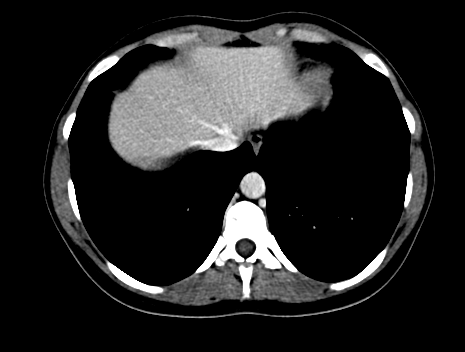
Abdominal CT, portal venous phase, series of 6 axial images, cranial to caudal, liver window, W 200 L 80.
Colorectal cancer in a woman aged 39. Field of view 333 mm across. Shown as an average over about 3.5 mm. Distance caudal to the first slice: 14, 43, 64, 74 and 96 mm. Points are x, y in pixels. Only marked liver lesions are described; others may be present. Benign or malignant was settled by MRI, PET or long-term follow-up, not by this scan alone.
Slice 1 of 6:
No focal lesion was marked in the liver shown.
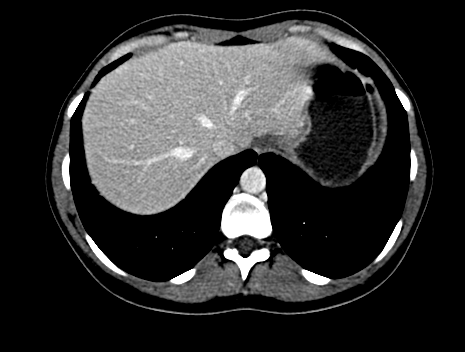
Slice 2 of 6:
No focal liver lesion is marked on this slice.
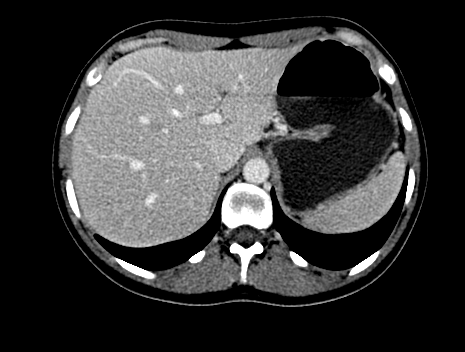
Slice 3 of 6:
No focal lesion was marked in the liver shown.
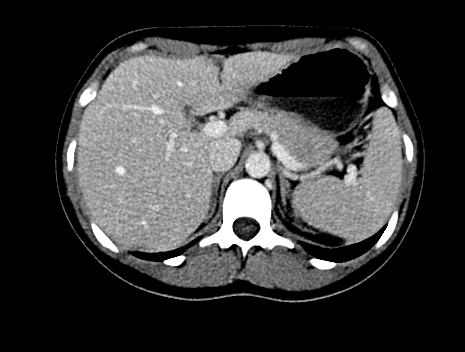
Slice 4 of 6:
A hypoattenuating focal lesion is seen in the left liver lobe; it measures about 11 by 6 mm on this slice. Location on the image: (216, 60).
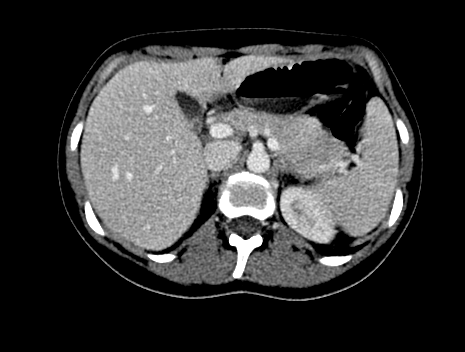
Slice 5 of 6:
This slice shows a hypoattenuating focal lesion of about 7 mm in the left hepatic lobe, subcapsular. Location on the image: (218, 61).
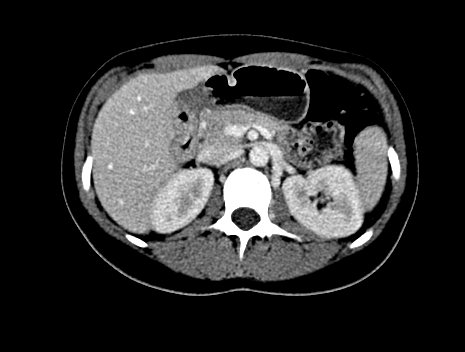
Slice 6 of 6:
No liver lesion is outlined on this slice.
Impression: The scan shows one marked liver lesion in the left lobe. Over all its slices, it spans 11 mm transverse, 11 mm anteroposterior and 19 mm craniocaudal, volume about 0.55 mL.
Outcome: It proved benign.